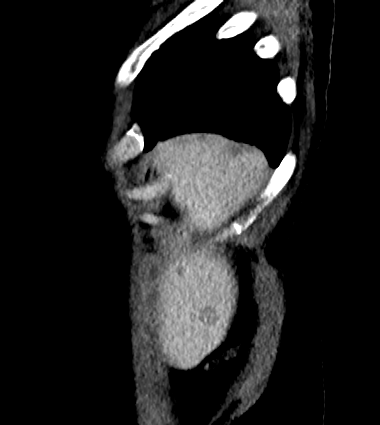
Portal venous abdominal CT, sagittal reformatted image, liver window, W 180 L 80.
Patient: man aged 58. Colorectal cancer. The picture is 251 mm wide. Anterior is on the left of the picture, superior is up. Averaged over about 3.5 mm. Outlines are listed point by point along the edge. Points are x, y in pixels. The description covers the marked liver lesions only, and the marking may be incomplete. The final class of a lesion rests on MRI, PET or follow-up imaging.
Findings: Three focal liver lesions are marked on this plane. (1) 21 by 13 mm mildly hypoattenuating lesion in the right hepatic lobe, outline (202, 305) (213, 305) (217, 311) (217, 315) (219, 316) (219, 321) (213, 324) (202, 324) (198, 321) (190, 321) (188, 313) (195, 313) (196, 309) (202, 308). (2) Hypoattenuating lesion, 7 mm, in the right liver lobe, subcapsular, with the plane passing through its right margin, outline (198, 136) (206, 136) (206, 143) (198, 143). (3) Hypoattenuating lesion, 6 mm, in the right lobe, with the plane passing through its right margin, outline (176, 269) (181, 269) (183, 275) (175, 275). Lesion 1 measures about 85 HU relative to about 100 HU in the background liver.
Impression: Multiple liver lesions in the right lobe, up to 21 mm here. All are hypoattenuating to the liver.
Outcome: All of them were malignant.